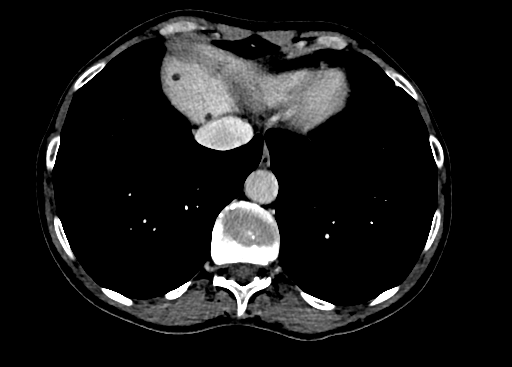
Portal venous abdominal CT, transverse slice, liver window.
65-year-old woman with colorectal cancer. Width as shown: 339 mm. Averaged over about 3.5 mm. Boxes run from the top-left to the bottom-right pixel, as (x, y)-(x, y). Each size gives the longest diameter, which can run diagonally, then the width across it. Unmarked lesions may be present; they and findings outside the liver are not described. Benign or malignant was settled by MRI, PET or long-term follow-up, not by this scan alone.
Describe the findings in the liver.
Two marked liver lesions are seen on this slice. (1) Hypoattenuating lesion, 0.7 cm, in the liver, near the hepatic dome, within (172, 72)-(182, 82). (2) 0.5 cm hypoattenuating lesion in the liver, near the dome, within (206, 113)-(212, 118).
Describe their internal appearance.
They are too small to characterize on this CT alone.
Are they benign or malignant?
Both were classed as benign on MRI, PET or follow-up.